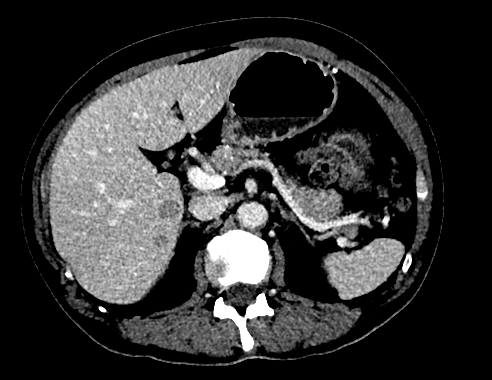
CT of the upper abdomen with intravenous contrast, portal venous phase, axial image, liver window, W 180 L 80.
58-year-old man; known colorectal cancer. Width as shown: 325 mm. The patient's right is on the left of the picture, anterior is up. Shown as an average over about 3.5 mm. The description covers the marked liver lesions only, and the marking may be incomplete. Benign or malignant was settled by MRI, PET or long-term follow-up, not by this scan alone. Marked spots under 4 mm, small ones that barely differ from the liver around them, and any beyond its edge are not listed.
Description: Hypoattenuating lesion in the right hepatic lobe, about 1.9 x 1.5 cm. It has about 25 HU lower attenuation than the background liver (80 versus 105 HU).
Summary: Hypoattenuating lesion of 1.9 cm in the right hepatic lobe.
Result of further work-up: Malignant.